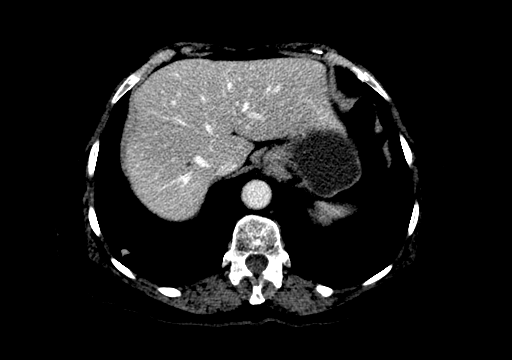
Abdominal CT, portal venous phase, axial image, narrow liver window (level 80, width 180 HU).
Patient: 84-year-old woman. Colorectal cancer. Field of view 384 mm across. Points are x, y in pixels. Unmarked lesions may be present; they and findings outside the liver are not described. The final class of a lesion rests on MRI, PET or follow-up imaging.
Liver: This slice shows a hypoattenuating lesion of about 6 mm in the liver. It is under 1 cm, too small to characterize on CT. It lies at (188, 163).
Impression: Hypoattenuating lesion of 6 mm in the liver.
Outcome: On further imaging or long-term follow-up, it proved benign.